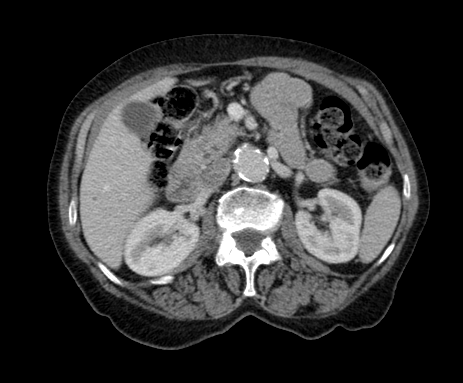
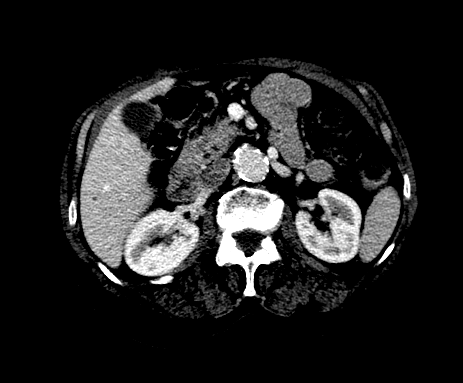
CT of the liver with intravenous contrast, portal venous phase, axial image, shown in an abdominal window and a narrow liver window.
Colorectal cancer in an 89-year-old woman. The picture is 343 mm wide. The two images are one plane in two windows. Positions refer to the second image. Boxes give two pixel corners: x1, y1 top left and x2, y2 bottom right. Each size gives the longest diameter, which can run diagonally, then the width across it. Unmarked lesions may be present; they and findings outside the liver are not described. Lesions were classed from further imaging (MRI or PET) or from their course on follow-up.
Hypoattenuating focal lesion in the right lobe, about 0.5 cm. It is under 1 cm, too small to characterize on CT. Position: x1=91 y1=196 x2=97 y2=201. On further imaging or long-term follow-up, it proved benign.